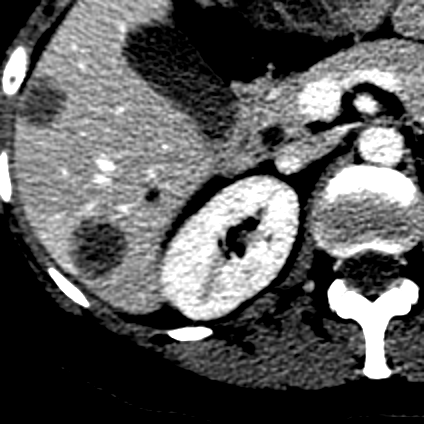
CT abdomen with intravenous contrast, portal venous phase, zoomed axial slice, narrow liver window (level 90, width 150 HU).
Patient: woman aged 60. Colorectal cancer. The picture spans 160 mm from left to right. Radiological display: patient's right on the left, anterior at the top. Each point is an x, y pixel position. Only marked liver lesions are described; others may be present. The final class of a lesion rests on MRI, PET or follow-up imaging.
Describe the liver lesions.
Three marked liver lesions are seen on this slice.
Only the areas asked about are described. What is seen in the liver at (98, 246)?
Rounded hypoattenuating focal lesion in the right hepatic lobe, posteriorly, about 23 by 22 mm. It measures about 45 HU relative to about 100 HU in the background liver. It was classed as malignant.
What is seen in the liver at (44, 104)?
Hypoattenuating lesion in the right hepatic lobe, about 19 by 15 mm. It measures about 55 HU relative to about 105 HU in the background liver. It proved malignant.
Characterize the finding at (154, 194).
Hypoattenuating focal lesion in the right lobe, about 8 by 6 mm. It is too small to characterize. On further imaging or long-term follow-up, it proved benign.